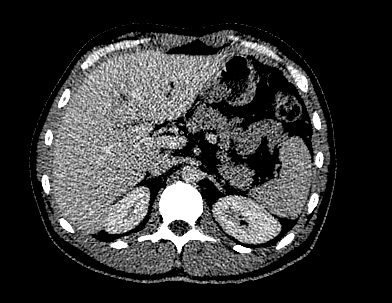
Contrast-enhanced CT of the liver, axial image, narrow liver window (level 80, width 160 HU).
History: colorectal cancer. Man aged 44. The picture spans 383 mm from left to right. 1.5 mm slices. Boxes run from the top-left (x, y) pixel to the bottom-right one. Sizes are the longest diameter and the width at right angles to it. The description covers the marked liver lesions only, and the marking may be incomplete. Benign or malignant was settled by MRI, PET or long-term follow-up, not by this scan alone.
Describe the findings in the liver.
Round hypoattenuating focal lesion in the liver, about 1.2 x 1.0 cm.
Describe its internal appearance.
Its attenuation is about 55 HU; the background liver is about 90 HU.
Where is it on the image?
Position: (119, 92) to (130, 101).
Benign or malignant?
Malignant.